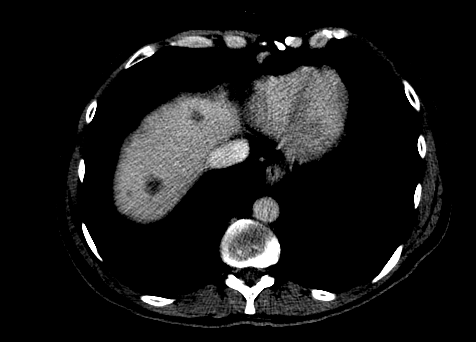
Portal venous liver CT, axial image, narrow liver window (level 100, width 160 HU).
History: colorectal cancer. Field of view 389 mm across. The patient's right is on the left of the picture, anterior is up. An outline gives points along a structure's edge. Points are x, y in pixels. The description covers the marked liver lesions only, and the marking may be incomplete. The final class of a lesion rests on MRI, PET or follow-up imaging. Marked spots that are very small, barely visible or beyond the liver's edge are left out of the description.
This slice shows at least two marked liver lesions. (1) 20 x 16 mm heterogeneous lesion in the right liver lobe, outline 144,175 152,175 159,180 162,179 161,184 164,185 165,187 162,187 158,193 152,196 147,192 146,193 144,190 145,185 143,183. (2) Hypoattenuating focal lesion, 9 mm, in the liver, outline 194,112 198,112 202,115 202,119 199,121 194,120 192,117 194,115. Lesion 2 is under 1 cm, too small to characterize on CT. Lesion 1 measures mostly 40 to 70 HU, relative to about 105 HU in the background liver. MRI, PET or follow-up imaging showed both to be benign.